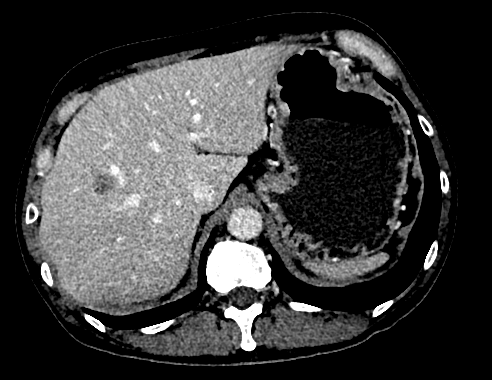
Liver CT with intravenous contrast, portal venous phase, transverse slice, liver window, W 180 L 80.
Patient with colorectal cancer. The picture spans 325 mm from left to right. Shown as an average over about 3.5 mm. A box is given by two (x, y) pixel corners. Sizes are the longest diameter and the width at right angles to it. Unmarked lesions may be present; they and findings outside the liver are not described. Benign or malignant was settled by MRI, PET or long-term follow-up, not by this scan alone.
{"findings": "Ovoid hypoattenuating lesion in the right liver lobe, about 18 x 14 mm.", "appearance": "Its attenuation is about 70 HU; the background liver is about 105 HU.", "position": "(91, 173)-(115, 196).", "impression": "Ovoid hypoattenuating lesion in the right liver lobe, 18 mm on this slice.", "outcome": "It was classed as malignant on MRI, PET or follow-up."}